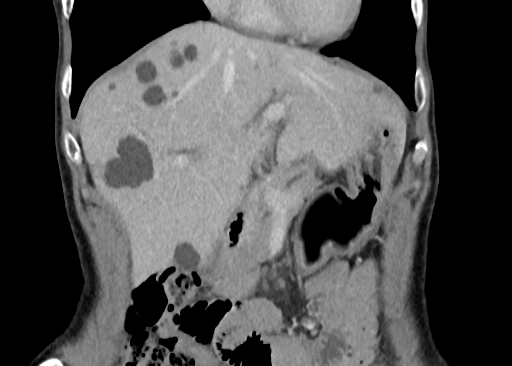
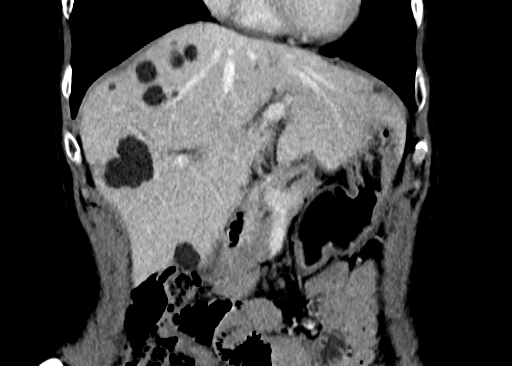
CT abdomen, portal venous phase, coronal reformatted image, soft-tissue window, then liver window.
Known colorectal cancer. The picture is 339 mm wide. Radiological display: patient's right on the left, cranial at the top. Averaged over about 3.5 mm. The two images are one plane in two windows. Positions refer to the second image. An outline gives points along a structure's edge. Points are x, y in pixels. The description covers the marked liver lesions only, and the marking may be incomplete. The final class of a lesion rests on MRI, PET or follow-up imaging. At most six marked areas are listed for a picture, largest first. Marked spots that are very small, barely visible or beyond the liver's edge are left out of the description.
FINDINGS: This plane shows at least six marked liver lesions. (1) Markedly hypoattenuating lesion, 3.8 x 3.2 cm, in the right lobe, outline (126, 136) (136, 136) (139, 140) (145, 141) (153, 159) (153, 173) (150, 177) (142, 180) (139, 183) (139, 186) (113, 186) (112, 184) (108, 184) (104, 177) (104, 170) (110, 165) (109, 160) (116, 157) (116, 149) (119, 148) (120, 140). (2) Markedly hypoattenuating lesion, 3.2 x 1.7 cm, about 10 HU, in the liver, outline (140, 60) (153, 60) (156, 67) (153, 82) (155, 85) (161, 85) (164, 91) (164, 99) (161, 100) (159, 104) (145, 104) (144, 92) (147, 90) (148, 86) (143, 81) (139, 81) (136, 71) (136, 67). (3) Markedly hypoattenuating lesion, 2.1 x 1.6 cm, about 10 HU, in the liver, subcapsular, outline (181, 241) (189, 241) (199, 254) (200, 259) (197, 263) (196, 269) (180, 269) (177, 264) (174, 252) (176, 245) (179, 245). (4) Hypoattenuating lesion, 2.0 x 1.4 cm, about 15 HU, in the liver, outline (174, 40) (176, 40) (176, 48) (178, 51) (180, 51) (186, 43) (193, 42) (198, 49) (196, 57) (194, 59) (187, 59) (183, 64) (173, 64) (172, 54) (175, 46). (5) 0.7 cm hypoattenuating lesion in the left lobe, subcapsular, outline (375, 83) (381, 83) (382, 90) (375, 91) (373, 88). (6) 0.6 cm hypoattenuating focal lesion in the right hepatic lobe, outline (109, 83) (115, 83) (113, 90) (110, 90). Lesions 5 and 6 are too small to characterize. Lesion 1's attenuation is about 10 HU; the background liver is about 105 HU. Its margin is well defined.
Conclusion: Multiple liver lesions in both lobes, up to 3.8 cm here. All are hypoattenuating to the liver.
Outcome: All of them proved benign.